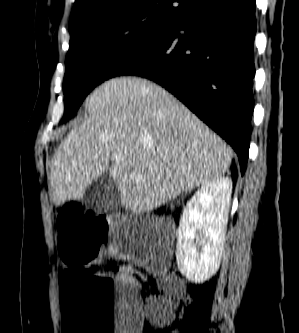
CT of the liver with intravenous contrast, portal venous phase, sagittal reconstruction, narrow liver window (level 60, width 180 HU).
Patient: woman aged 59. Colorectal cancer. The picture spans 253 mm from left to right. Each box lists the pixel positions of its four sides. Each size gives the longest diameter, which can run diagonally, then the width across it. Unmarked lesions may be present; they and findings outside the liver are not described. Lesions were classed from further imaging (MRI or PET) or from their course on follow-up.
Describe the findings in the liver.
No liver lesion was outlined on this plane.